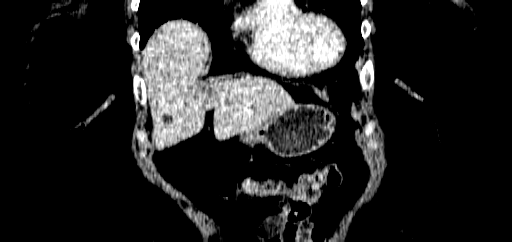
Contrast-enhanced abdominal CT, coronal reformatted image, narrow liver window (level 40, width 150 HU).
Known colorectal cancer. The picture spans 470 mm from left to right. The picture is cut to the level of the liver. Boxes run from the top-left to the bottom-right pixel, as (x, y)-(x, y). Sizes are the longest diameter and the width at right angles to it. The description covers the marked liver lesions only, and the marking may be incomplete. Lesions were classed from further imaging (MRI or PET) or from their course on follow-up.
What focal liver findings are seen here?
An oval markedly hypoattenuating focal lesion is seen in the liver; it measures about 1.3 x 0.7 cm on this plane.
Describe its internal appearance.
Its attenuation is about 5 HU; the background liver is about 80 HU. Its margin is well defined.
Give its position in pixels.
Its bounding box is (162, 115)-(174, 121).
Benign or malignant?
On further imaging or long-term follow-up, it proved benign.